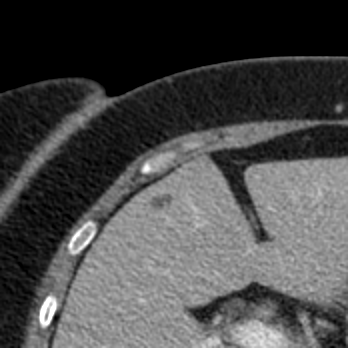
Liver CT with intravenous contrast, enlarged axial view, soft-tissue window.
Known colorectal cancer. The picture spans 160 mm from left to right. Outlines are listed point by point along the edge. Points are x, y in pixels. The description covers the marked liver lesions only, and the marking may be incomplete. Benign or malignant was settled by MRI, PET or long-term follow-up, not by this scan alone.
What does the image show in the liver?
A markedly hypoattenuating focal lesion is seen in the liver; it measures about 1.3 x 0.9 cm on this slice.
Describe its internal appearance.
Its attenuation is about 10 HU; the background liver is about 70 HU. It is well circumscribed.
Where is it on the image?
Its outline runs through 158,192 160,194 171,192 171,195 175,196 175,201 171,202 169,211 165,207 163,211 155,213 150,209 148,200 150,196 155,196.
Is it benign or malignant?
On further imaging or long-term follow-up, it proved benign.